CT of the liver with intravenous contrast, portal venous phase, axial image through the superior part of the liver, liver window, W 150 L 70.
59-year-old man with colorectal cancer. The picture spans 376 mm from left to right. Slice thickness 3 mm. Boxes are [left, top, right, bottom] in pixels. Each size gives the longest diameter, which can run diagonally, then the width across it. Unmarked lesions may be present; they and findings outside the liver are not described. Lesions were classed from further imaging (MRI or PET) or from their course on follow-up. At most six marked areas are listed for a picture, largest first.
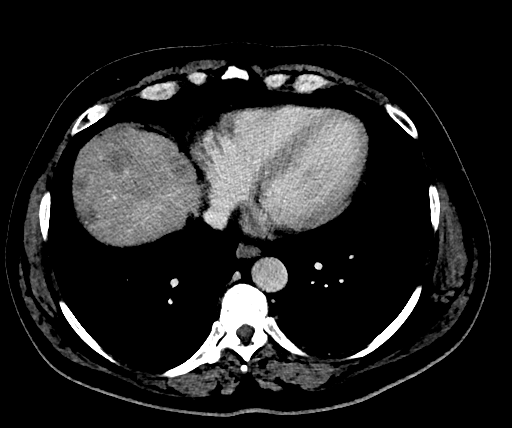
Three marked liver lesions are seen on this slice. (1) Mildly hypoattenuating focal lesion, 20 x 14 mm, in the right liver lobe, within [110, 149, 132, 172]. (2) Mildly hypoattenuating lesion, 19 x 10 mm, about 55 HU, in the liver, within [170, 155, 186, 179]. (3) 11 x 9 mm hypoattenuating lesion in the right hepatic lobe, about 50 HU, within [85, 209, 97, 223]. Lesion 1 measures about 55 HU relative to about 70 HU in the background liver. All of them were classed as malignant.